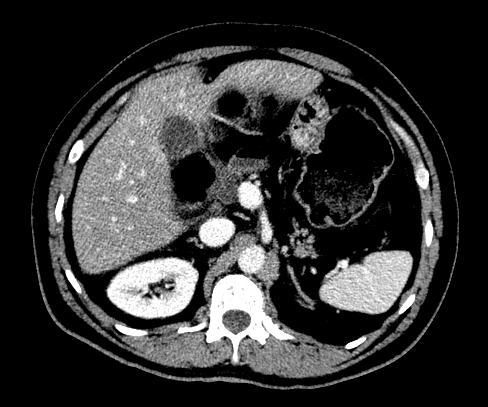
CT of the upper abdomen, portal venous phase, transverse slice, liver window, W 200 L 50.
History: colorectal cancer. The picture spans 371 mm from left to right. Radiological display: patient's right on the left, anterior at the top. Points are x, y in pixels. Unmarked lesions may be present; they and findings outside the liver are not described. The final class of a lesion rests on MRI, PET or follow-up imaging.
A hypoattenuating focal lesion is seen in the left liver lobe, subcapsular; it measures about 6 mm on this slice. This is a slice through the inferior margin of the lesion. Position: (201, 70). It proved benign.